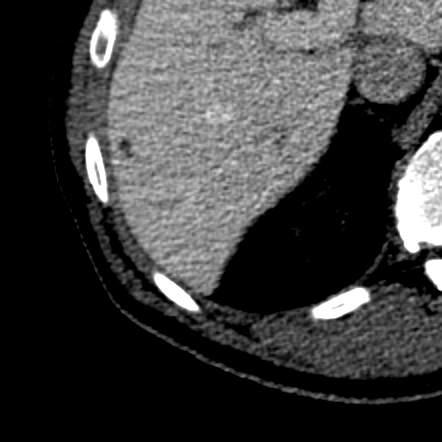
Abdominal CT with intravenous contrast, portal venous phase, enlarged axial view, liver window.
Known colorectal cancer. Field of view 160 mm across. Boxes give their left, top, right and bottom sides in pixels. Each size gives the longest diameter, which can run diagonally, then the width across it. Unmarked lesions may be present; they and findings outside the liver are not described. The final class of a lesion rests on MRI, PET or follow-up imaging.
Liver: This slice shows a hypoattenuating lesion of about 0.8 x 0.6 cm in the right lobe. It is under 1 cm, too small to characterize on CT. Location on the image: left=118, top=138, right=133, bottom=157.
Summary: Hypoattenuating lesion of 0.8 cm in the right lobe.
Outcome: On further imaging or long-term follow-up, it proved benign.